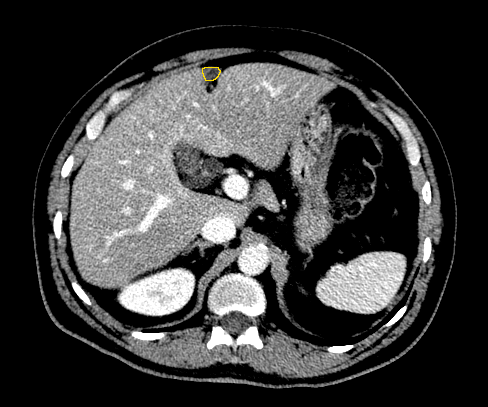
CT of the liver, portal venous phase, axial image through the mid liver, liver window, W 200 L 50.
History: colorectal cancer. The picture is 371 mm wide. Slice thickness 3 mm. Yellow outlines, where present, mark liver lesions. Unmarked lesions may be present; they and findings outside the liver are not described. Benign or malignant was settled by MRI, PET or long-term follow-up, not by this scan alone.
FINDINGS: This slice shows a markedly hypoattenuating lesion of about 12 by 10 mm in the left liver lobe, subcapsular. It measures about 10 HU relative to about 70 HU in the background liver.
Summary: Markedly hypoattenuating lesion of 12 mm in the left liver lobe.
Final classification: It proved benign.